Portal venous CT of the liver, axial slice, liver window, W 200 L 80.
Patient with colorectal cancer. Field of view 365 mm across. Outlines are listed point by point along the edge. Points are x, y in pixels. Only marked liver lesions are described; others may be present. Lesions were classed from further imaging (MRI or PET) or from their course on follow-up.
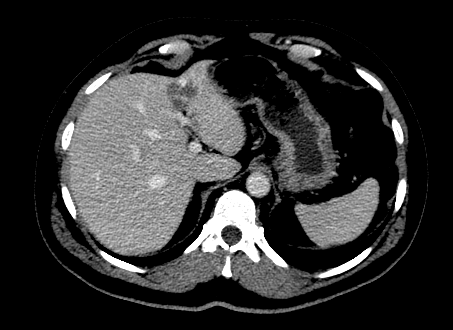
Round heterogeneous lesion in the liver, about 2.6 x 2.6 cm. Most of it measures between 50 and 85 HU, relative to about 100 HU in the background liver. Outline: (182, 78) (190, 79) (192, 84) (194, 86) (197, 86) (198, 88) (195, 97) (188, 102) (189, 107) (187, 109) (183, 109) (173, 104) (168, 99) (167, 95) (168, 84) (176, 82). It proved benign.